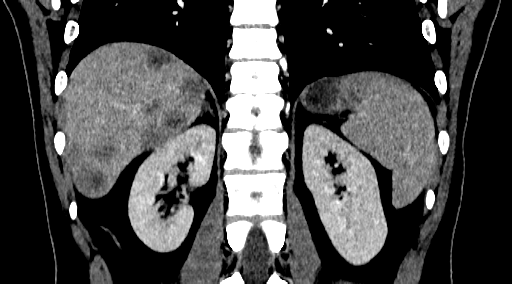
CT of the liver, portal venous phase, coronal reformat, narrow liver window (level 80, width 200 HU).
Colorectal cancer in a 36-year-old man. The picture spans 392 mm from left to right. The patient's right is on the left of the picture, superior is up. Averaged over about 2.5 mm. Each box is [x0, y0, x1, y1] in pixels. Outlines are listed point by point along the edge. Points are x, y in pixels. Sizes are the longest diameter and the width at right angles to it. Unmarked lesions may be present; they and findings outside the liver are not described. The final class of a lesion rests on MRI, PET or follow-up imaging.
Five marked areas are seen in the liver on this plane. Areas 2 and 5 are parts of one outlined lesion. (1) 4.0 x 4.0 cm heterogeneous lesion in the right hepatic lobe, within [69, 143, 114, 192]. (2) Irregular heterogeneous mass lesion, 3.9 x 1.9 cm, mostly 35 to 65 HU, in the right lobe, outline 167,110 178,110 184,113 185,120 181,128 166,128 165,126 162,140 153,145 147,145 144,143 141,135 143,130 150,122 158,122 158,124 161,125 164,111. (3) Hypoattenuating lesion, 2.5 x 2.0 cm, about 50 HU, in the liver, subcapsular, within [181, 74, 207, 102]. (4) 1.8 x 1.4 cm oval hypoattenuating lesion in the right hepatic lobe, subcapsular, about 40 HU, within [147, 49, 170, 66]. (5) 1.4 x 1.1 cm hypoattenuating lesion in the right hepatic lobe, about 55 HU, within [146, 99, 161, 113]. Area 1's attenuation varies from about 45 to 80 HU, relative to about 85 HU in the background liver. All of them were classed as malignant.